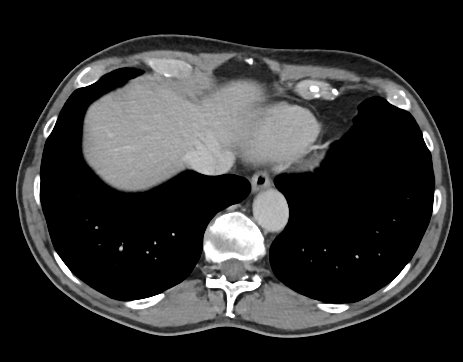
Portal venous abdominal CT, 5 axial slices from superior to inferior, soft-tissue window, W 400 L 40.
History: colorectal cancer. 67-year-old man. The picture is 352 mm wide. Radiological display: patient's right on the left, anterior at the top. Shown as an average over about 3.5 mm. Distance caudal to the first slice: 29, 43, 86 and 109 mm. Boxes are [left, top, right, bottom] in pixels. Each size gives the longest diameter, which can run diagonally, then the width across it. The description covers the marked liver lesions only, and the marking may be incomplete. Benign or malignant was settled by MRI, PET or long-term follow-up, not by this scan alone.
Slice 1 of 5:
No liver lesion was outlined on this slice. The liver measures about 95 HU.
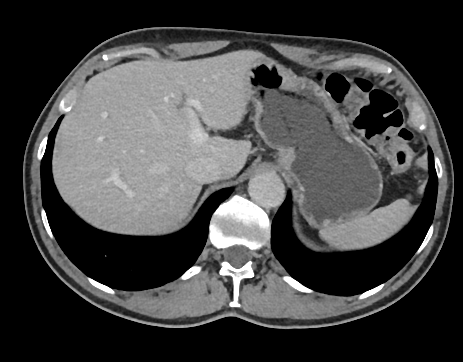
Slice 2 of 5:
No focal liver lesion is marked on this slice. The liver measures about 95 HU.
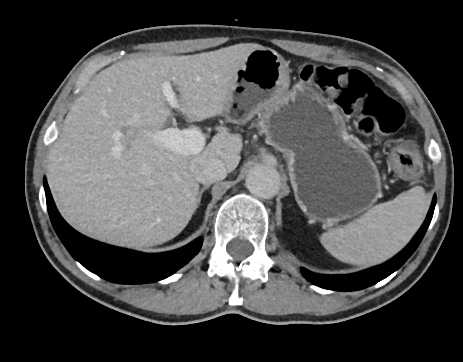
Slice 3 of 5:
No focal lesion was marked in the liver shown. Liver attenuation is about 95 HU.
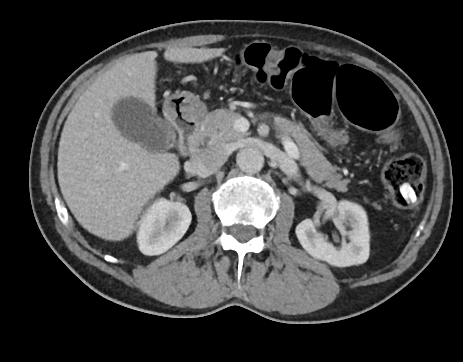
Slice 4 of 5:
No focal lesion was marked in the liver shown. Liver attenuation is about 95 HU.
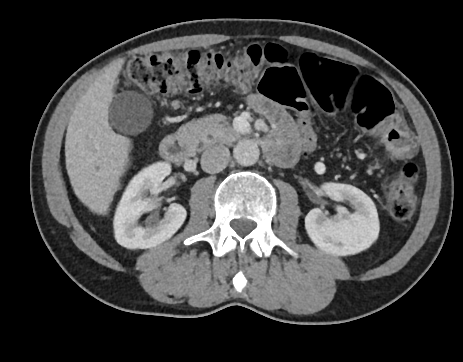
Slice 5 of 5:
There is a hypoattenuating lesion in the right lobe, in its inferior part, measuring about 0.6 cm. It is under 1 cm, too small to characterize on CT. It lies within [95, 165, 101, 171].
Summary: The scan shows one marked liver lesion in the right lobe.
Outcome: It was classed as benign on MRI, PET or follow-up.